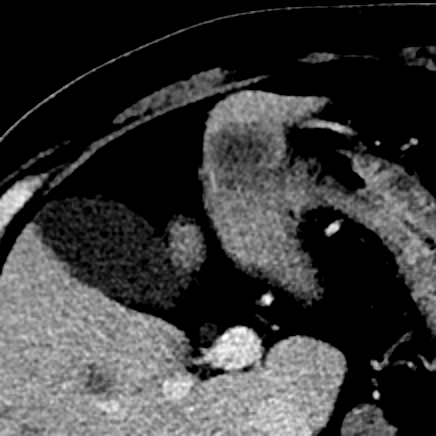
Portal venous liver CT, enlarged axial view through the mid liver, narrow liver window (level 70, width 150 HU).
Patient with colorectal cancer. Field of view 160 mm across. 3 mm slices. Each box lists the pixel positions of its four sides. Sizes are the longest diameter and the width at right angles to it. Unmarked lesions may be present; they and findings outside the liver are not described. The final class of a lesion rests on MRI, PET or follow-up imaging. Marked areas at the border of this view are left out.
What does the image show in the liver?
At least two marked liver lesions are seen on this slice.
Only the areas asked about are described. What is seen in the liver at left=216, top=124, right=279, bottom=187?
Round hypoattenuating lesion in the liver, about 25 x 25 mm. It has about 25 HU lower attenuation than the adjacent liver (40 versus 65 HU). It proved malignant.
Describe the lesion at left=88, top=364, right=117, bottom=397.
Oval hypoattenuating lesion in the right liver lobe, about 14 x 10 mm. It measures about 50 HU relative to about 85 HU in the background liver. It proved to be malignant.